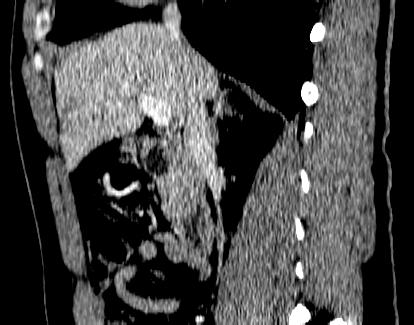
CT of the upper abdomen with intravenous contrast, portal venous phase, sagittal reformat, liver window.
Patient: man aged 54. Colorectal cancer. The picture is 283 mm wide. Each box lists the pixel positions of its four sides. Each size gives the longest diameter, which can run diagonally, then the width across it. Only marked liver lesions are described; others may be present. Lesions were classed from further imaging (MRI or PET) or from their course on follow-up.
Findings: There is an oval hypoattenuating focal lesion in the left liver lobe, measuring about 13 x 9 mm. It has about 20 HU lower attenuation than the background liver (65 versus 85 HU). Position: left=57, top=102, right=74, bottom=113.
Summary: Oval hypoattenuating focal lesion in the left liver lobe, 13 mm on this plane.
Final class: Benign.